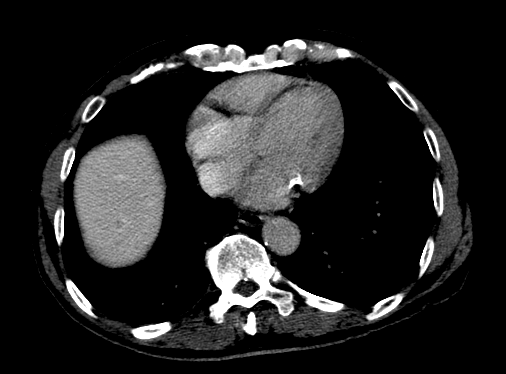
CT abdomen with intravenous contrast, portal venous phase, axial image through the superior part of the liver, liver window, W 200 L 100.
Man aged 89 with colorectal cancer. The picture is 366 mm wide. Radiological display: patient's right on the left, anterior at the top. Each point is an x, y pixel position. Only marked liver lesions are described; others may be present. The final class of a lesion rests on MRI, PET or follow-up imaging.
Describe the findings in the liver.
Nearly isoattenuating lesion in the right hepatic lobe, about 5 mm.
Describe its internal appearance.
It is under 1 cm, too small to characterize on CT.
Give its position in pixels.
Location on the image: (116, 182).
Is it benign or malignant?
MRI, PET or follow-up imaging showed it to be benign.